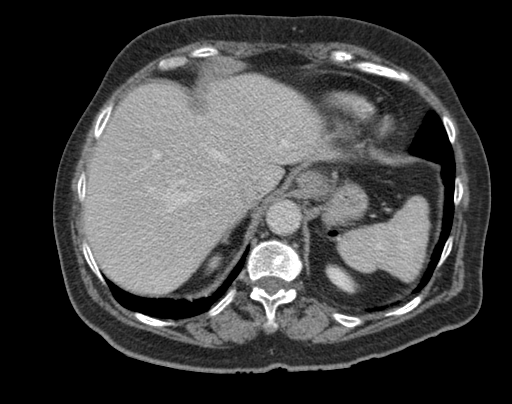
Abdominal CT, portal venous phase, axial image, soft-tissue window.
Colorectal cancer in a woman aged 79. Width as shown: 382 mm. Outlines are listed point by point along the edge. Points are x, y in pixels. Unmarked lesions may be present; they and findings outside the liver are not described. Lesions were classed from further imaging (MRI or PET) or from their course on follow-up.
No focal liver lesion is marked on this slice. The liver measures about 100 HU.